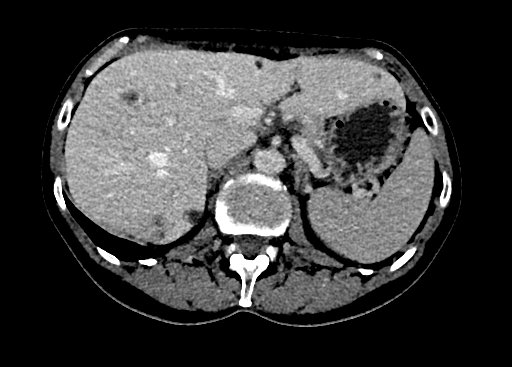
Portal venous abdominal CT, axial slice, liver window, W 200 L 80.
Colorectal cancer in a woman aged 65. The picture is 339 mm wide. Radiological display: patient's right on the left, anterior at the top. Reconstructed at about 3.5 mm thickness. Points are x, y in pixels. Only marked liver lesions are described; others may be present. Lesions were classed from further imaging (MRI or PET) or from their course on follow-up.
{"findings": "Five focal liver lesions are marked on this slice. (1) 9 mm hypoattenuating lesion in the liver, subcapsular, with the slice passing through its inferior margin, at (194, 215). (2) Hypoattenuating lesion, 7 mm, in the left lobe, at (377, 76). (3) Hypoattenuating lesion, 7 mm, in the left lobe, at (259, 65). (4) Hypoattenuating focal lesion, 7 x 5 mm, in the right liver lobe, with the slice passing through its superior margin, at (133, 97). (5) Hypoattenuating lesion, 7 x 5 mm, in the right liver lobe, posteriorly, with the slice passing through its superior margin, at (158, 221). Lesions 2 and 3 are too small to characterize.", "impression": "Five liver lesions in both lobes, the largest 9 mm on this slice. All are hypoattenuating to the liver.", "outcome": "All of them proved benign."}